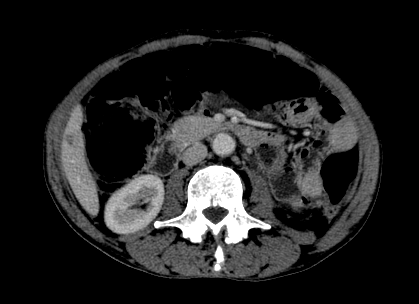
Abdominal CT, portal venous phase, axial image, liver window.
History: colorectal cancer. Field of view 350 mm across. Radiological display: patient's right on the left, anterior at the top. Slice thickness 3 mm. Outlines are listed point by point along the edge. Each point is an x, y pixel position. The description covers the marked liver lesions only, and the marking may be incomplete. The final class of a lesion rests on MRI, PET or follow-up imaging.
- Findings: This slice shows a hypoattenuating focal lesion of about 0.9 x 0.6 cm in the right hepatic lobe. This is a slice through the superior margin of the lesion.
- Position: Its edge follows (68, 135) (71, 135) (73, 138) (72, 144) (70, 144) (67, 140).
- Impression: Hypoattenuating focal lesion of 0.9 cm in the right hepatic lobe.
- Outcome: On further imaging or long-term follow-up, it proved malignant.